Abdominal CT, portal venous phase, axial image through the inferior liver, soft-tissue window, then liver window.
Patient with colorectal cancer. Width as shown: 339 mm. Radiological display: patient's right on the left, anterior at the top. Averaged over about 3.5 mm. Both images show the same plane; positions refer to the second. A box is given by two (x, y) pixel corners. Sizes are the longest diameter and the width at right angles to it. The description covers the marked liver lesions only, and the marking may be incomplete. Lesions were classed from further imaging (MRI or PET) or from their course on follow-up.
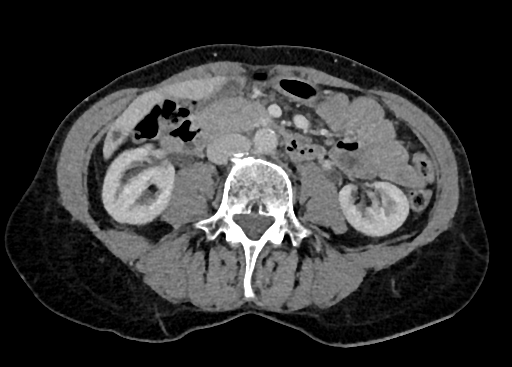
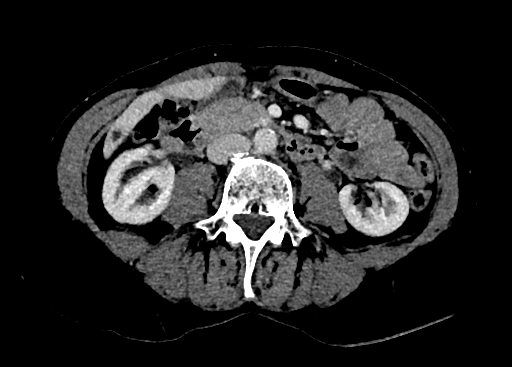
Description: A hypoattenuating lesion is seen in the right hepatic lobe, in its inferior part; it measures about 7 mm on this slice. Location on the image: (111, 130)-(121, 140).
Conclusion: Hypoattenuating lesion in the right hepatic lobe, up to 7 mm here.
Final class: Benign.